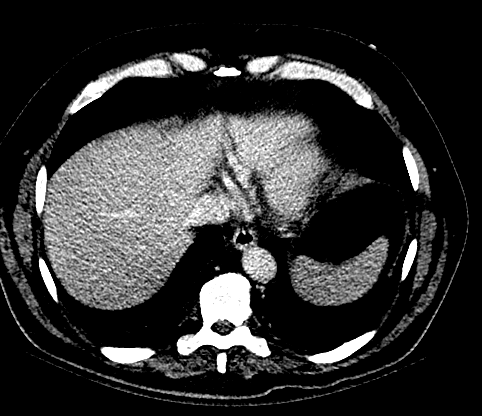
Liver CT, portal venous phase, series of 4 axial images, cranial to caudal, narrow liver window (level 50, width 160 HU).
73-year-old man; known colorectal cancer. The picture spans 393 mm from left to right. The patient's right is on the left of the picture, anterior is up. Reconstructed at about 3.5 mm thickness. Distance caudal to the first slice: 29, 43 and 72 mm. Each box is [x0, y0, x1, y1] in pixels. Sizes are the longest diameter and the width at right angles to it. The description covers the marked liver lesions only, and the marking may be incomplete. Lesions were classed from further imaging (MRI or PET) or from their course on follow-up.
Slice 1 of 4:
No focal liver lesion is marked on this slice.
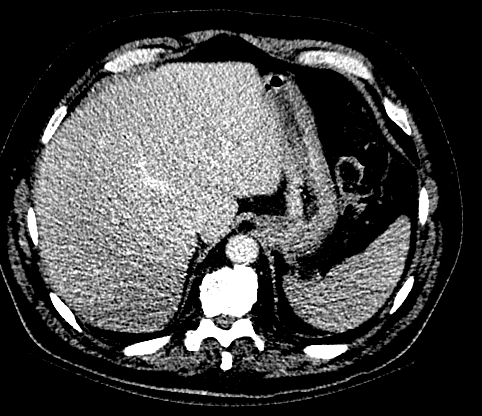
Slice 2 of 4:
No focal lesion was marked in the liver shown.
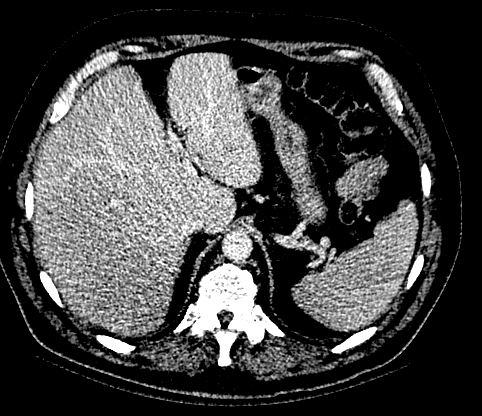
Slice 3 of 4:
No liver lesion is outlined on this slice.
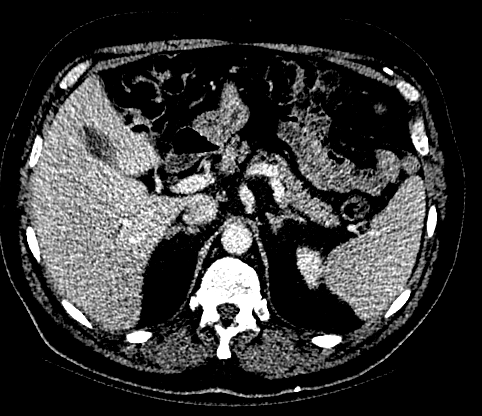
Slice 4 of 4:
No focal liver lesion is marked on this slice.
IMPRESSION: No focal liver lesion is marked in this scan.